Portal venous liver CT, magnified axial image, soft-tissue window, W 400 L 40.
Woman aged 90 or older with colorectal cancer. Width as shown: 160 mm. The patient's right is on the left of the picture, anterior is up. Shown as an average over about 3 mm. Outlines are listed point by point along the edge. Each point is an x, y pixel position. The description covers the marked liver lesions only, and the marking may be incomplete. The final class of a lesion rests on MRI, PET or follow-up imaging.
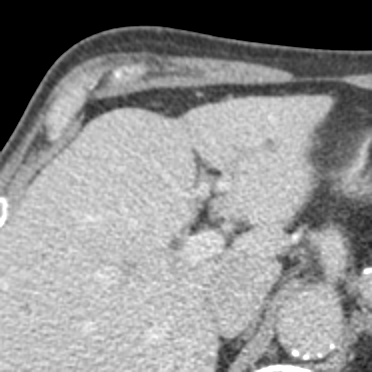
Findings: This slice shows a hypoattenuating lesion of about 10 by 7 mm in the left lobe. It measures about 110 HU relative to about 150 HU in the background liver. Its outline runs through (270, 136) (277, 146) (275, 153) (254, 151) (262, 138).
Conclusion: Hypoattenuating lesion in the left lobe, up to 10 mm here.
Outcome: On further imaging or long-term follow-up, it proved benign.